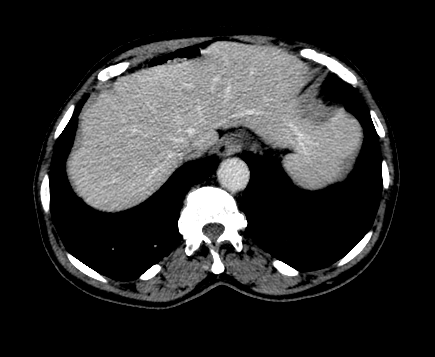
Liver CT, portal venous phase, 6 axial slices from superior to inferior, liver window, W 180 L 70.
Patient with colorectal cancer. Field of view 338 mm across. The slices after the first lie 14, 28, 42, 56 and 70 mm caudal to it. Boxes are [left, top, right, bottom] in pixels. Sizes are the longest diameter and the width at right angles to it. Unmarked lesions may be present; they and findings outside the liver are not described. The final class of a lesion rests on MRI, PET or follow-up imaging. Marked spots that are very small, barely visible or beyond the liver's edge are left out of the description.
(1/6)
No liver lesion was outlined on this slice.
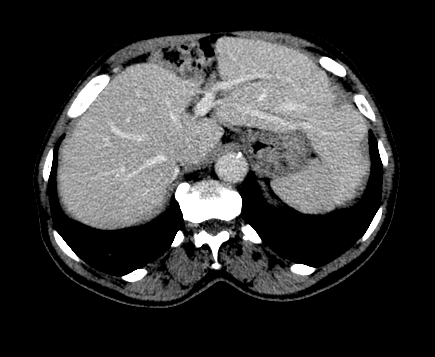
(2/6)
No focal liver lesion is marked on this slice.
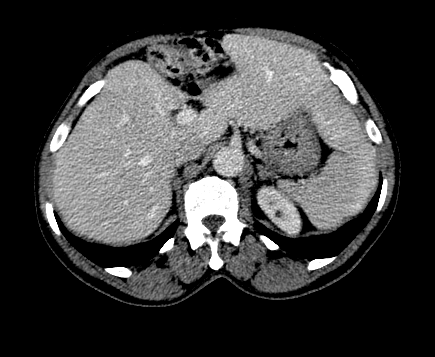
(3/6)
No focal liver lesion is marked on this slice.
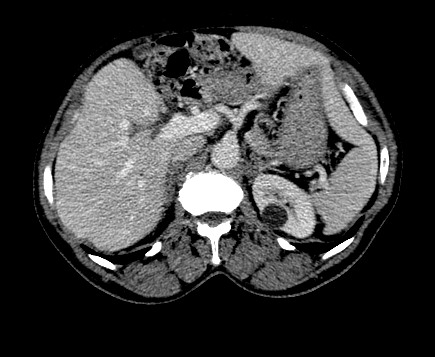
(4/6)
No focal liver lesion is marked on this slice.
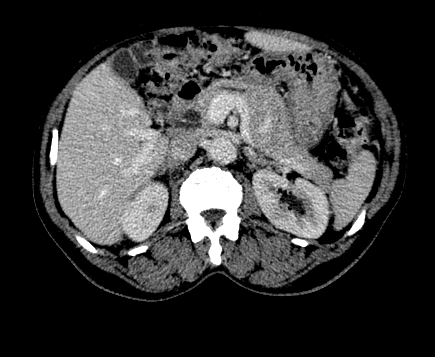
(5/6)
No focal lesion was marked in the liver shown.
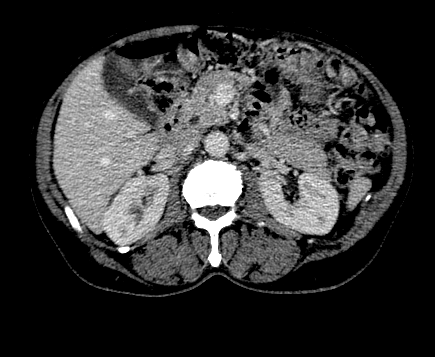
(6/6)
No focal liver lesion is marked on this slice.
Impression: No focal liver lesion, benign or malignant, was marked in this scan.